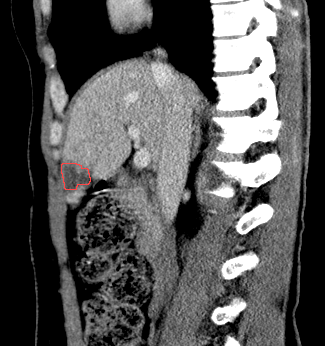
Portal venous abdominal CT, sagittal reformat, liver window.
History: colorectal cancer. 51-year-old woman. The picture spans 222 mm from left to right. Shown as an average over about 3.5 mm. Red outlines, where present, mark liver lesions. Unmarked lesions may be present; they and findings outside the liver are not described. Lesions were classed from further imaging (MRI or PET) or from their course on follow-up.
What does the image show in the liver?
Rounded hypoattenuating lesion in the left hepatic lobe, about 20 x 17 mm.
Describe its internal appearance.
Its attenuation is about 45 HU; the background liver is about 95 HU.
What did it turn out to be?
On further imaging or long-term follow-up, it proved benign.